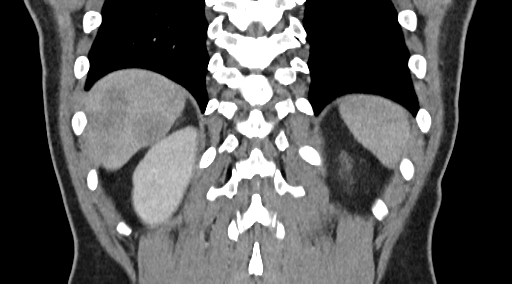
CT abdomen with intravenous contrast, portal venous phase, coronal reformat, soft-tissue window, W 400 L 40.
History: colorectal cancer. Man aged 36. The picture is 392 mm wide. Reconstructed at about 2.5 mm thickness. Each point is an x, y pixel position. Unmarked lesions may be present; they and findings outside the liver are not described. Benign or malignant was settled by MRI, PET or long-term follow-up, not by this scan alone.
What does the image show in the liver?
Two focal liver lesions are marked on this plane.
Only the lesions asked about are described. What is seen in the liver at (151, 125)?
Round hypoattenuating focal lesion in the right hepatic lobe, about 28 by 23 mm. Its attenuation is about 60 HU; the background liver is about 85 HU. It was classed as malignant.
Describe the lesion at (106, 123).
Hypoattenuating lesion in the right liver lobe, about 60 by 29 mm. Its attenuation is about 60 HU; the background liver is about 80 HU. It proved malignant.